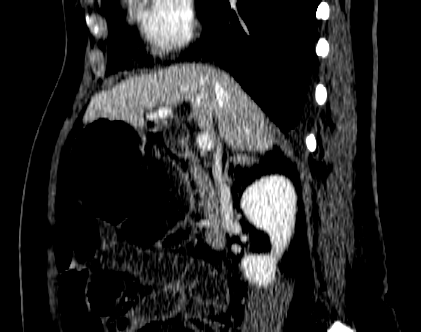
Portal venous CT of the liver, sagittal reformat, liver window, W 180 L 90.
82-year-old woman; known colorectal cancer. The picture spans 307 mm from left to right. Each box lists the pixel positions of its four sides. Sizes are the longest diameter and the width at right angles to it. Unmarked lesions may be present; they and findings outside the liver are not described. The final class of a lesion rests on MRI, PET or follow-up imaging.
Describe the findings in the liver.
There is a markedly hypoattenuating focal lesion in the liver, measuring about 13 by 12 mm.
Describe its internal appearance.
Its attenuation is about 5 HU; the background liver is about 100 HU.
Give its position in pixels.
It lies within left=176, top=102, right=191, bottom=117.
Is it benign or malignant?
Benign lesion.